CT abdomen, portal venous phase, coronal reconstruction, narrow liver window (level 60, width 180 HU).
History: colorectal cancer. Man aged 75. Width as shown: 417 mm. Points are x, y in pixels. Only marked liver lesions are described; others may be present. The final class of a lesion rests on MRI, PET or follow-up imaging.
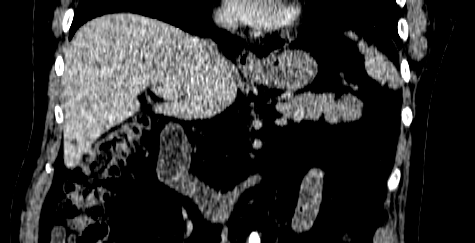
Liver: Hypoattenuating lesion in the right liver lobe, about 0.8 x 0.6 cm. It is too small to characterize on this CT alone. It lies at (74, 142).
IMPRESSION: Hypoattenuating lesion in the right liver lobe, 0.8 cm on this plane.
Outcome: It was classed as benign on MRI, PET or follow-up.